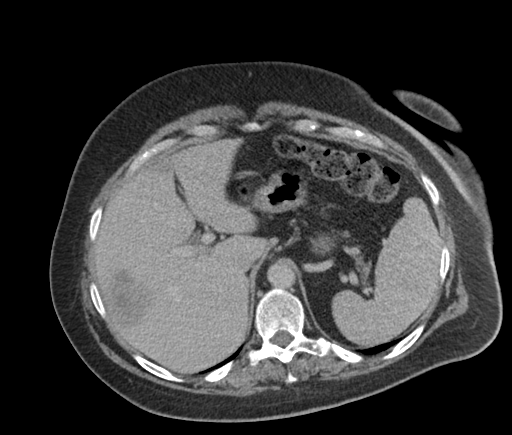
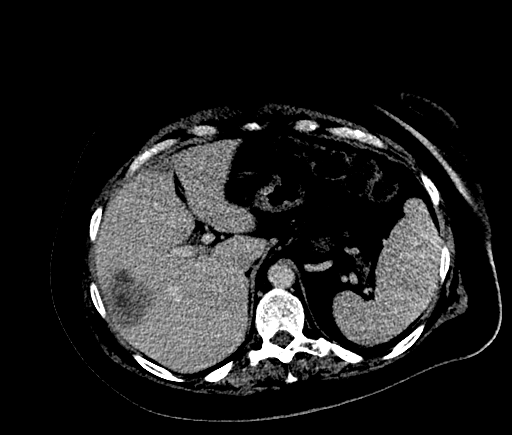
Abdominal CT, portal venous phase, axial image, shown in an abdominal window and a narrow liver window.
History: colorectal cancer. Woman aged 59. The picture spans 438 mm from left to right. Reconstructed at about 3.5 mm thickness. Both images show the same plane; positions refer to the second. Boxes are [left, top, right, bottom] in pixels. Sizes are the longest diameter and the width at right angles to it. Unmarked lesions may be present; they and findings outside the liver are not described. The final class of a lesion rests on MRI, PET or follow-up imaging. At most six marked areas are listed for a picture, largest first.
Liver: This slice shows two marked liver lesions. (1) Hypoattenuating mass lesion, 49 by 38 mm, in the right liver lobe, within [108, 271, 151, 327]. (2) 14 by 11 mm mildly hypoattenuating focal lesion in the liver, about 55 HU, within [154, 160, 169, 173]. Lesion 1 measures about 55 HU relative to about 85 HU in the background liver.
Impression: Two liver lesions, the larger 49 mm on this slice.
Outcome: Lesion 2 was malignant; lesion 1 was benign. These classes come from MRI, PET or follow-up.